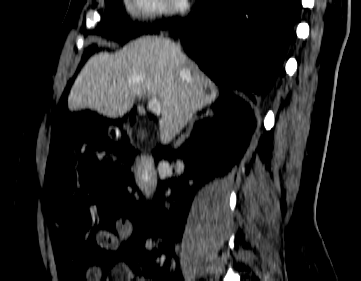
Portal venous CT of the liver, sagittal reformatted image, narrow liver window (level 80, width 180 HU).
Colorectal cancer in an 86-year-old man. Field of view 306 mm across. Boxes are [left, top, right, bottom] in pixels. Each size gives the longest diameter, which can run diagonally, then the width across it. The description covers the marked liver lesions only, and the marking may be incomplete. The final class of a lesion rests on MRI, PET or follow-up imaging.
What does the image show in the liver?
A hypoattenuating lesion is seen in the right liver lobe; it measures about 8 mm on this plane.
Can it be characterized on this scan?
It is too small to characterize on this CT alone.
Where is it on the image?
It lies within [204, 85, 212, 93].
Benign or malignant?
MRI, PET or follow-up imaging showed it to be benign.